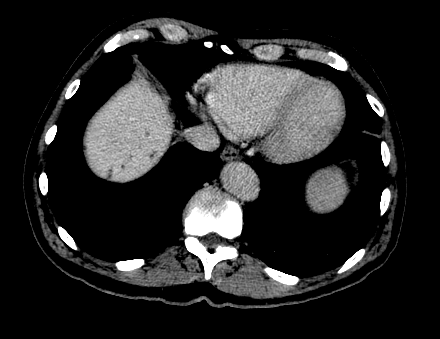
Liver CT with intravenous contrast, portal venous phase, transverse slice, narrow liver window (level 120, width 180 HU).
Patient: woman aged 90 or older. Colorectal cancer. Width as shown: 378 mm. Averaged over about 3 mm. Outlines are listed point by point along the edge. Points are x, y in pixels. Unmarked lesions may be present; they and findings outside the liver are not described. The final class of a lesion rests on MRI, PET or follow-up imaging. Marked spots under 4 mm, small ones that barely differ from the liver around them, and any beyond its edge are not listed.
Findings: At least two marked liver lesions are seen on this slice. (1) 0.9 x 0.7 cm hypoattenuating focal lesion in the right hepatic lobe, outline (109, 169) (111, 169) (113, 172) (113, 175) (111, 178) (107, 178) (105, 175) (107, 170). (2) 0.8 cm hypoattenuating lesion in the right lobe, outline (154, 151) (157, 153) (157, 157) (155, 159) (151, 159) (149, 156).
Summary: Multiple liver lesions in the right lobe, up to 0.9 cm here.
Final classification: Both proved benign.